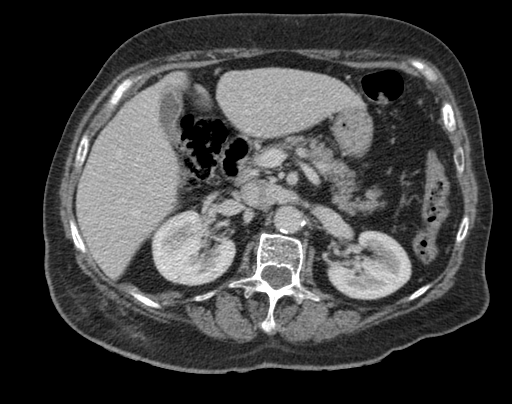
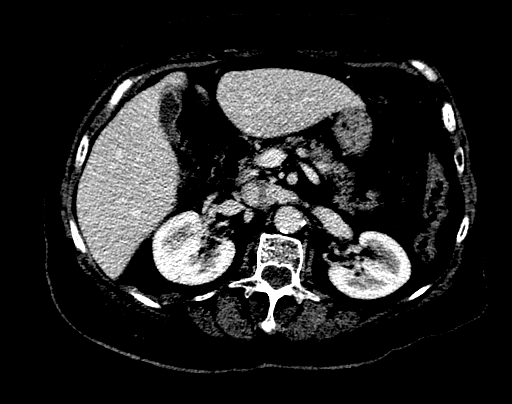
CT of the liver with intravenous contrast, portal venous phase, axial image, shown in an abdominal window and a narrow liver window.
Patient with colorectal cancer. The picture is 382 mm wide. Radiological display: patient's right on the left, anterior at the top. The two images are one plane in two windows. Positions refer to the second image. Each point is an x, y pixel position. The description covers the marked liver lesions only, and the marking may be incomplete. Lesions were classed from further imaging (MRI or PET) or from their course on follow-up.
Description: No focal liver lesion is marked on this slice. The liver measures about 110 HU.